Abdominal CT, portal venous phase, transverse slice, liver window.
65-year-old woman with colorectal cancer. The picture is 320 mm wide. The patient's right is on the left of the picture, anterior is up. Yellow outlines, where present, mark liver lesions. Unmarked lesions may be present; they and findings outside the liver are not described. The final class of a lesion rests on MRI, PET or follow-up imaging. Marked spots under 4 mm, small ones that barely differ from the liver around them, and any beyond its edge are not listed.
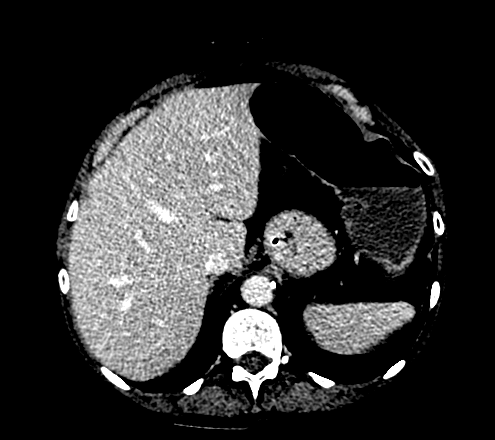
Description: No liver lesion was outlined on this slice. Liver attenuation is about 120 HU.